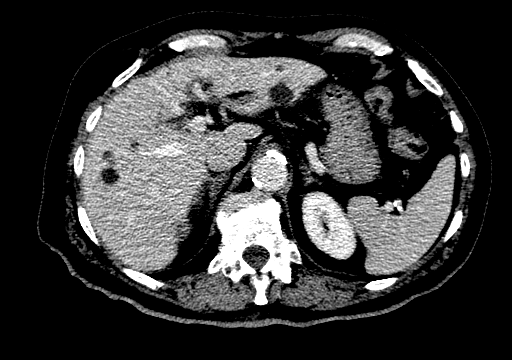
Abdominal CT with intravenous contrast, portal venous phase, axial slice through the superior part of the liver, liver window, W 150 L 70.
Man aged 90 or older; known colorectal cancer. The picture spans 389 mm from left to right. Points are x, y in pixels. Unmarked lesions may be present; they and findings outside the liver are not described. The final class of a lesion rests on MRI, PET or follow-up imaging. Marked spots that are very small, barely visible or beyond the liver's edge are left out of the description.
Findings: This slice shows at least five marked liver lesions. (1) Hypoattenuating focal lesion, 2.7 x 1.4 cm, in the right hepatic lobe, at (109, 176). (2) Ovoid markedly hypoattenuating lesion, 1.9 x 1.4 cm, in the left hepatic lobe, at (281, 93). (3) 0.7 cm hypoattenuating lesion in the left lobe, at (280, 67). (4) 0.8 x 0.6 cm hypoattenuating lesion in the right hepatic lobe, posteriorly, with the slice passing through its inferior margin, at (180, 227). (5) Hypoattenuating focal lesion, 0.5 cm, in the right liver lobe, at (134, 145). Lesions 3 and 5 are under 1 cm, too small to characterize on CT. Lesion 1 has about 85 HU lower attenuation than the background liver (10 versus 95 HU). It is well defined.
Conclusion: Multiple liver lesions in both lobes, up to 2.7 cm here. All are hypoattenuating to the liver.
Final classification: All of them proved benign.